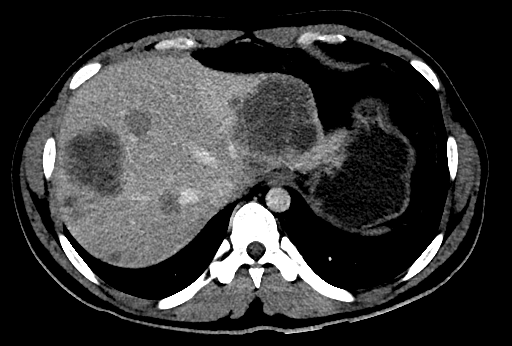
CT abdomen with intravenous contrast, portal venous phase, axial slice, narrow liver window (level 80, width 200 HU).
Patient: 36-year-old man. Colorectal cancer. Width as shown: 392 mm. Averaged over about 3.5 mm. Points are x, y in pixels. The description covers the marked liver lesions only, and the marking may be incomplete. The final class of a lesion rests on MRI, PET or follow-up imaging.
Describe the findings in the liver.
This slice shows six marked areas in the liver.
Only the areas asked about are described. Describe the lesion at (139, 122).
Round hypoattenuating lesion in the right hepatic lobe, about 2.0 x 1.9 cm. It has about 30 HU lower attenuation than the background liver (60 versus 90 HU). It proved malignant.
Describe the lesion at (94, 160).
Rounded hypoattenuating mass in the right lobe, about 5.4 x 5.1 cm. It measures about 35 HU relative to about 85 HU in the background liver. It was classed as malignant.
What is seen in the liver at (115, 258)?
Hypoattenuating focal lesion in the right liver lobe, posteriorly, subcapsular, about 0.8 cm. It is under 1 cm, too small to characterize on CT. MRI, PET or follow-up imaging showed it to be malignant.